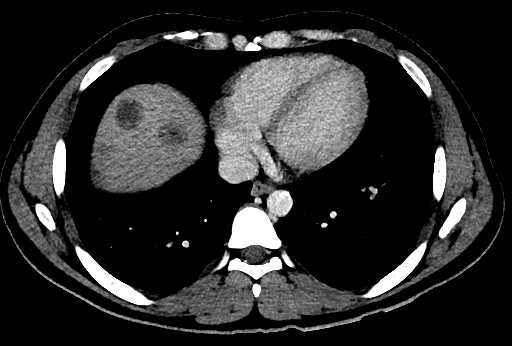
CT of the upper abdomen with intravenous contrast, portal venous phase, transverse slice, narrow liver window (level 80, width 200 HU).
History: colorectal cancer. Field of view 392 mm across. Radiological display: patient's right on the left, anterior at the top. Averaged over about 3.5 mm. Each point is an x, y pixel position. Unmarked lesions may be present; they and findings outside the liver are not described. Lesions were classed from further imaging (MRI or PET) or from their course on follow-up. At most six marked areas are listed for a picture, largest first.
FINDINGS: This slice shows three marked liver lesions. (1) Heterogeneous lesion, 4.0 x 2.0 cm, in the right hepatic lobe, subcapsular, with the slice passing through its superior margin, at (98, 168). (2) 2.3 x 2.1 cm round hypoattenuating focal lesion in the right hepatic lobe, anteriorly, about 30 HU, at (129, 112). (3) 2.2 x 1.6 cm ovoid hypoattenuating focal lesion in the liver, about 45 HU, at (170, 134). Most of lesion 1 measures between 15 and 60 HU, relative to about 75 HU in the background liver.
Impression: Three liver lesions, the largest 4.0 cm on this slice.
Final classification: All of them were malignant.